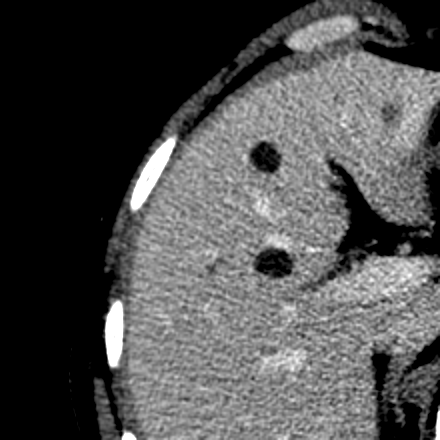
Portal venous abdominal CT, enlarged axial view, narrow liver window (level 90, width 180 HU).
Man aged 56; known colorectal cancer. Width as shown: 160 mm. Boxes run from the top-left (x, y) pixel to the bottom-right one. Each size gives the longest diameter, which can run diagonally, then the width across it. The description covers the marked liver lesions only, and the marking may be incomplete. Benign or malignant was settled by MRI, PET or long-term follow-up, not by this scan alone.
FINDINGS: Four focal liver lesions are marked on this slice. (1) 1.5 x 1.1 cm markedly hypoattenuating lesion in the right lobe, within (254, 248) to (293, 279). (2) 1.2 x 1.1 cm round markedly hypoattenuating lesion in the right hepatic lobe, anteriorly, about 10 HU, within (250, 142) to (281, 173). (3) 0.7 cm hypoattenuating lesion in the liver, within (382, 102) to (397, 121). (4) Hypoattenuating lesion, 0.4 cm, in the right lobe, within (206, 260) to (217, 271). Lesions 3 and 4 are too small to characterize. Lesion 1 has about 90 HU lower attenuation than the background liver (5 versus 95 HU). It is well circumscribed.
Summary: Four liver lesions, the largest 1.5 cm on this slice. All are hypoattenuating to the liver.
Final class: All of them proved benign.